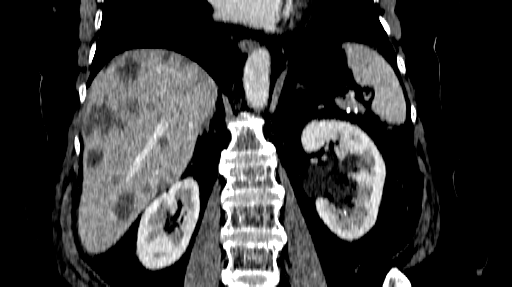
CT of the liver, portal venous phase, coronal reformatted image, liver window, W 160 L 70.
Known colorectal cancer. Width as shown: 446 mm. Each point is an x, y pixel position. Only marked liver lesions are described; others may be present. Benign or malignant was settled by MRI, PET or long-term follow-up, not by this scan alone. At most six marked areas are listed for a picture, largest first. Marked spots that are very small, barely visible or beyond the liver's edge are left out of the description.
Findings: This plane shows at least ten marked areas in the liver. Some of them are parts of one outlined lesion. (1) 36 by 33 mm hypoattenuating lesion in the right lobe, at (103, 116). (2) Ovoid hypoattenuating lesion, 25 by 18 mm, in the right hepatic lobe, at (123, 208). (3) Rounded hypoattenuating lesion, 21 by 19 mm, in the right hepatic lobe, at (128, 69). (4) Round hypoattenuating lesion, 18 by 15 mm, in the right lobe, at (93, 156). (5) Oval hypoattenuating lesion, 12 by 9 mm, in the right lobe, at (132, 105). (6) Hypoattenuating focal lesion, 9 mm, in the right lobe, at (147, 188). Area 6 is under 1 cm, too small to characterize on CT. Area 1's attenuation is about 40 HU; the background liver is about 75 HU.
Impression: Multiple liver lesions in the right lobe, up to 36 mm here. All are hypoattenuating to the liver.
Outcome: On further imaging or long-term follow-up, all of them proved malignant.